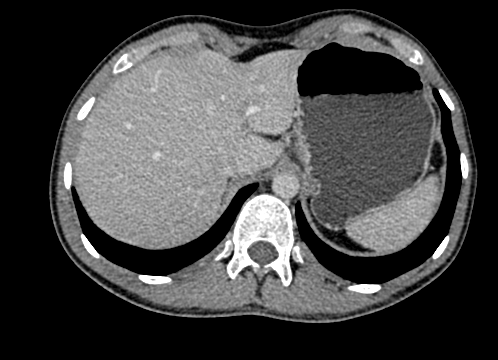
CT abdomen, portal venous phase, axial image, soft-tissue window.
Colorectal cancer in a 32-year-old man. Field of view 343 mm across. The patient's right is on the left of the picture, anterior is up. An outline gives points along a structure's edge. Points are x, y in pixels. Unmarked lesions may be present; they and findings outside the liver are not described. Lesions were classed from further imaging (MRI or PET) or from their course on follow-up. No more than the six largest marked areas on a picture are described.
Description: No focal lesion was marked in the liver shown.